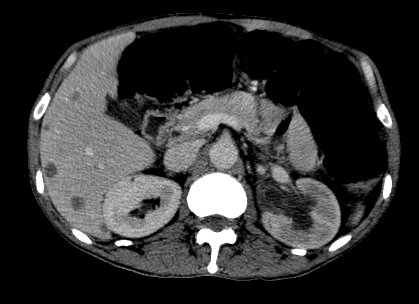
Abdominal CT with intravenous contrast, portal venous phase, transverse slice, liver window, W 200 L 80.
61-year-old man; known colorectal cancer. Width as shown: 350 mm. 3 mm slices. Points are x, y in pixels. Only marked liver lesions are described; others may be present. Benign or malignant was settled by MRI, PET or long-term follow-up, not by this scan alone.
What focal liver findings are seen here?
Five marked liver lesions are seen on this slice.
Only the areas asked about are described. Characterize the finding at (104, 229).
Hypoattenuating focal lesion in the right lobe, about 8 x 6 mm. It is too small to characterize on this CT alone. It was classed as malignant on MRI, PET or follow-up.
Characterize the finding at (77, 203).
Hypoattenuating lesion in the right lobe, about 11 x 10 mm. Its attenuation is about 45 HU; the background liver is about 90 HU. It proved malignant.
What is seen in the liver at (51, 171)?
Round hypoattenuating lesion in the right hepatic lobe, about 12 x 12 mm. It has about 50 HU lower attenuation than the background liver (40 versus 90 HU). It proved malignant.